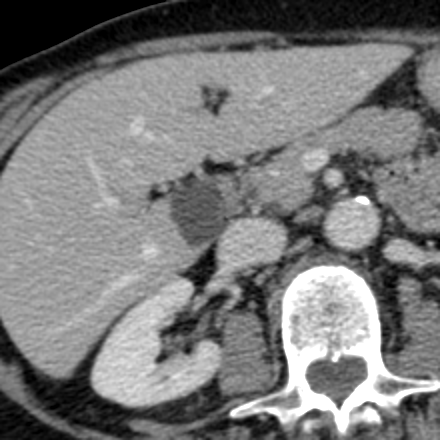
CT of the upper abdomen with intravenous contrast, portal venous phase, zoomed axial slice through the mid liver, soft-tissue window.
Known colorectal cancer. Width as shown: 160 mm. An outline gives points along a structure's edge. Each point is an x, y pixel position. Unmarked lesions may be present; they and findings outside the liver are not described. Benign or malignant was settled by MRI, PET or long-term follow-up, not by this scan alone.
- Findings: There is a markedly hypoattenuating lesion in the liver, measuring about 25 x 21 mm.
- Appearance: Its attenuation is about 10 HU; the background liver is about 100 HU.
- Position: Its edge follows (198, 178) (217, 188) (225, 210) (225, 221) (219, 237) (211, 243) (186, 245) (176, 231) (172, 198) (176, 186).
- Impression: Markedly hypoattenuating lesion of 25 mm in the liver.
- Outcome: On further imaging or long-term follow-up, it proved benign.